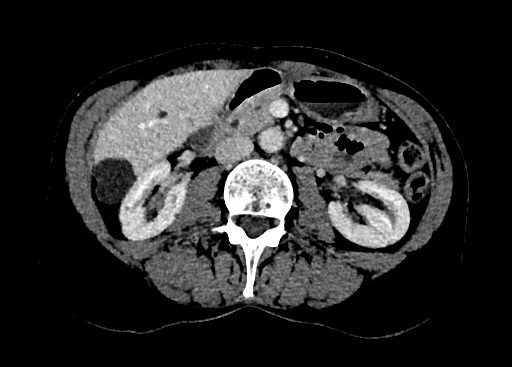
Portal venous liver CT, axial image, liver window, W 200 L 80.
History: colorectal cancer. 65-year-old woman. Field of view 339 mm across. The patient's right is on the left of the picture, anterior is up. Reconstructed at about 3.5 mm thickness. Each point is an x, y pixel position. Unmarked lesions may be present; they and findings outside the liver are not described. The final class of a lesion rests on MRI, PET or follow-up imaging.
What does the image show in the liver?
Two marked liver lesions are seen on this slice.
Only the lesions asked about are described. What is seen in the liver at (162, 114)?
Hypoattenuating focal lesion in the liver, about 0.8 x 0.6 cm. It is too small to characterize on this CT alone. It was classed as benign on MRI, PET or follow-up.
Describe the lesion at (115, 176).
Markedly hypoattenuating focal lesion in the right hepatic lobe, inferiorly, subcapsular, about 3.2 x 2.9 cm. It measures about 10 HU relative to about 110 HU in the background liver. It is well defined. It proved benign.